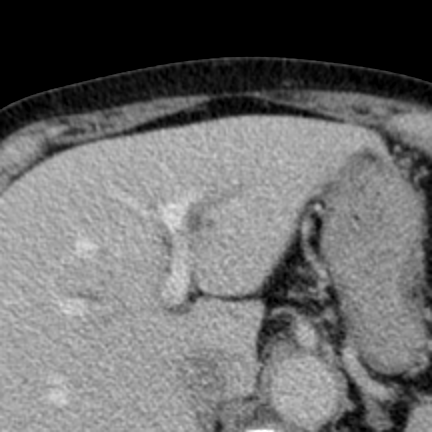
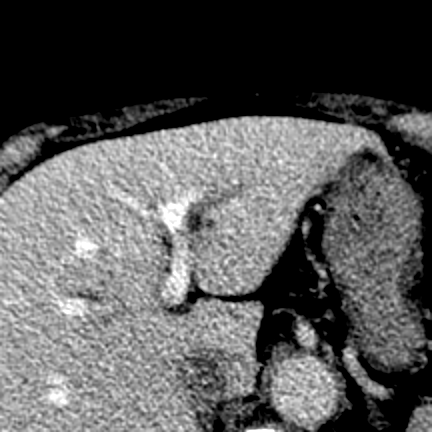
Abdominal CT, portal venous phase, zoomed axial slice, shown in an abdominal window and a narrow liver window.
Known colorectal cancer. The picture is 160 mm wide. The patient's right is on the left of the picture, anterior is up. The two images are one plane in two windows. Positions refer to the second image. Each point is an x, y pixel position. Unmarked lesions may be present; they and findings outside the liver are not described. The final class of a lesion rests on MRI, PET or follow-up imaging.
This slice shows a hypoattenuating focal lesion of about 0.5 cm in the liver. It is too small to characterize. Position: (210, 222). MRI, PET or follow-up imaging showed it to be benign.